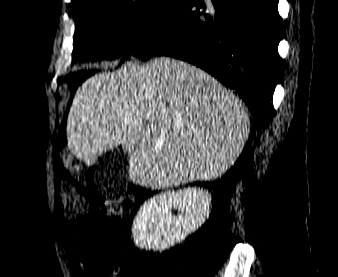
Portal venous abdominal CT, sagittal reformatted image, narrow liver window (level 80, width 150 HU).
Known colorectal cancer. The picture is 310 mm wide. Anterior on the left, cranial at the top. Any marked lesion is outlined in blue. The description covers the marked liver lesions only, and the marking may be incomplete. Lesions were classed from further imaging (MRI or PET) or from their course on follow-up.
No focal liver lesion is marked on this plane. Liver attenuation is about 95 HU.